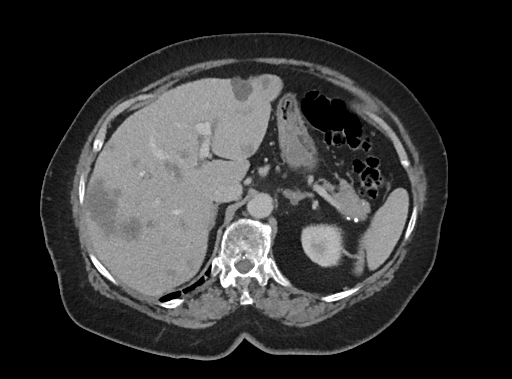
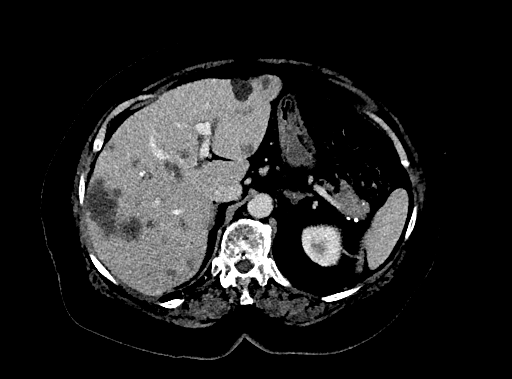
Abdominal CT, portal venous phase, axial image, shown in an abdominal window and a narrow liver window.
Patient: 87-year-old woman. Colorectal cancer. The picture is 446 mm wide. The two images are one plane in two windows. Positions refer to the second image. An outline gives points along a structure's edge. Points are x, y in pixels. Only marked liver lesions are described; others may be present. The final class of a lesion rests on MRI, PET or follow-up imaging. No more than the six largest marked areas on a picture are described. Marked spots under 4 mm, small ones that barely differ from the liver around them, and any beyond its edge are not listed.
This slice shows at least ten marked areas in the liver. Some of them are parts of one outlined lesion. (1) 64 x 38 mm irregularly shaped hypoattenuating mass in the right hepatic lobe, outline (98, 179) (102, 179) (105, 187) (108, 189) (121, 190) (121, 196) (118, 199) (118, 221) (124, 222) (131, 218) (138, 219) (142, 226) (138, 239) (127, 239) (121, 233) (107, 237) (96, 223) (88, 216) (86, 210) (86, 199) (91, 184). (2) 21 x 16 mm oval markedly hypoattenuating lesion in the left lobe, subcapsular, about 15 HU, outline (235, 77) (238, 77) (250, 85) (251, 87) (245, 98) (239, 99) (234, 96) (231, 80). (3) Hypoattenuating lesion, 20 x 11 mm, about 45 HU, in the liver, outline (166, 161) (174, 163) (180, 167) (182, 174) (181, 178) (178, 179) (173, 175) (170, 175) (166, 171) (164, 167) (164, 163). (4) 12 x 10 mm rounded hypoattenuating lesion in the left liver lobe, about 40 HU, outline (262, 77) (268, 77) (271, 81) (270, 86) (267, 89) (263, 89) (260, 84) (260, 79). (5) Hypoattenuating lesion, 11 x 10 mm, about 55 HU, in the left liver lobe, subcapsular, outline (245, 144) (253, 145) (253, 152) (251, 154) (243, 153) (242, 147). (6) 8 mm hypoattenuating focal lesion in the right liver lobe, outline (190, 259) (193, 261) (192, 267) (188, 267) (186, 264) (186, 262). Area 6 is too small to characterize on this CT alone. Area 1 measures about 35 HU relative to about 80 HU in the background liver. Areas 1, 4, 5 and 6 were malignant; areas 2 and 3 were benign.